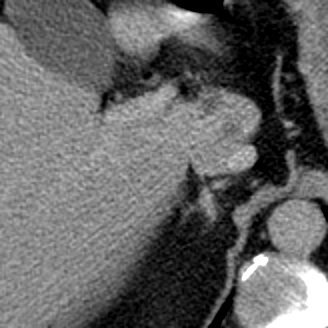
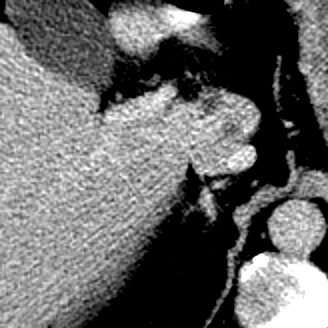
CT abdomen, enlarged axial view, soft-tissue window, then liver window.
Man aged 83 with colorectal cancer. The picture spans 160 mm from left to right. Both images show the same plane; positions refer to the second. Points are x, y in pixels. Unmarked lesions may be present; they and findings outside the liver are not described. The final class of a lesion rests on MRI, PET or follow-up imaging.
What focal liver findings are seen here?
Two marked liver lesions are seen on this slice.
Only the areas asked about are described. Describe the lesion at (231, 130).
Hypoattenuating focal lesion in the liver, about 9 mm. It was classed as benign.
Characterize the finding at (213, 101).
Hypoattenuating lesion in the liver, about 9 mm. It is too small to characterize. On further imaging or long-term follow-up, it proved benign.